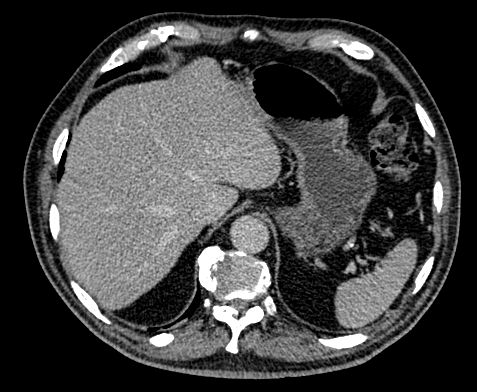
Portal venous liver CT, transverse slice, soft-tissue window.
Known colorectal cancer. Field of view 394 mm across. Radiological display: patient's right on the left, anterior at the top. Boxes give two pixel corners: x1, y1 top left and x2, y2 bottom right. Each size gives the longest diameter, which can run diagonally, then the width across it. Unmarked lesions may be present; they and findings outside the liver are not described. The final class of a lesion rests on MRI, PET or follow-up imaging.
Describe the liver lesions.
No focal liver lesion is marked on this slice.